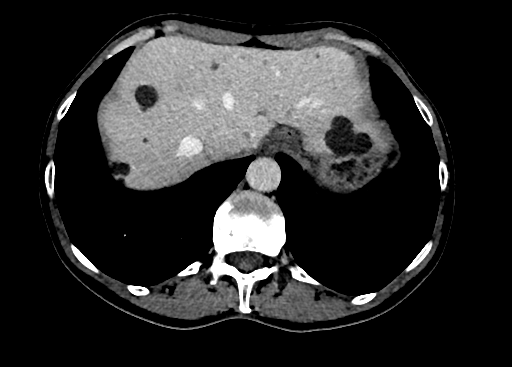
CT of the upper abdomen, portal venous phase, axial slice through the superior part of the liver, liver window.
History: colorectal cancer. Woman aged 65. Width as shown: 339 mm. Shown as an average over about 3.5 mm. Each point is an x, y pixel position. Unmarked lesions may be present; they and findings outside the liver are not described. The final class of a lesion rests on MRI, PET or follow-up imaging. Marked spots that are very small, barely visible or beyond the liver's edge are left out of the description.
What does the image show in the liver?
This slice shows at least five marked liver lesions.
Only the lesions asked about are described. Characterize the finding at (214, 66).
Hypoattenuating focal lesion in the left lobe, about 7 mm. It is too small to characterize. MRI, PET or follow-up imaging showed it to be benign.
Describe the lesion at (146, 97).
Markedly hypoattenuating focal lesion in the liver, about 18 by 14 mm. Its attenuation is about 10 HU; the background liver is about 105 HU. It is well circumscribed. It proved benign.
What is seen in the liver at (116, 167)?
Markedly hypoattenuating lesion in the right hepatic lobe, subcapsular, about 13 by 8 mm. Its attenuation is about -10 HU; the adjacent liver is about 95 HU. It is well circumscribed. It proved to be benign.